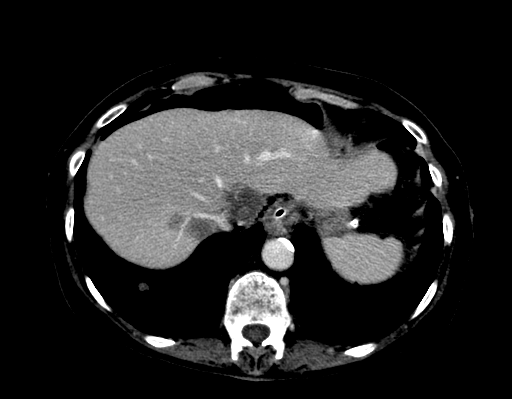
Portal venous CT of the liver, three planes through one lesion, narrow liver window (level 80, width 200 HU).
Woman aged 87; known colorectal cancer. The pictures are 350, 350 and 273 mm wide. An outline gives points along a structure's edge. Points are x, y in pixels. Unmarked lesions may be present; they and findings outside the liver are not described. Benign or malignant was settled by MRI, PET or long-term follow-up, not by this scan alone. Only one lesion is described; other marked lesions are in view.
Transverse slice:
There is a round hypoattenuating focal lesion in the liver, subcapsular, measuring about 16 x 14 mm. Its attenuation is about 50 HU; the background liver is about 95 HU. Its outline runs through (194, 218) (206, 219) (210, 223) (210, 229) (206, 236) (195, 238) (188, 233) (188, 224) (191, 219).
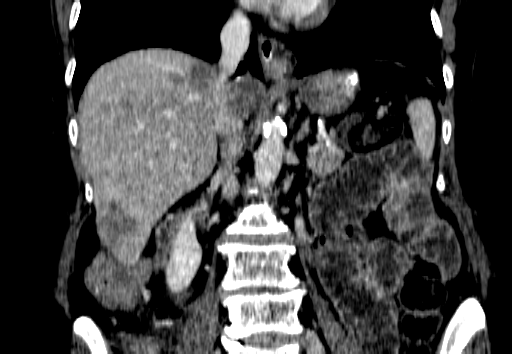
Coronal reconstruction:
21 x 16 mm. Its edge follows (193, 61) (203, 61) (203, 63) (207, 64) (209, 67) (209, 84) (208, 87) (204, 87) (203, 90) (196, 90) (195, 87) (191, 87) (188, 78) (188, 70).
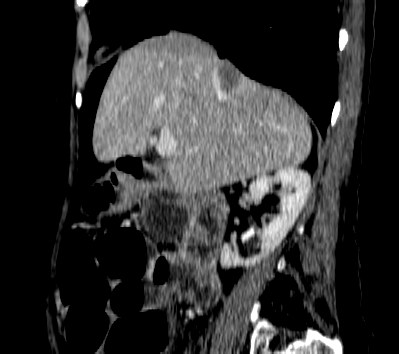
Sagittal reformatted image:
21 x 14 mm. Its outline runs through (222, 61) (230, 61) (231, 64) (234, 64) (235, 69) (240, 76) (235, 87) (231, 87) (230, 90) (225, 90) (225, 88) (222, 87) (221, 79) (218, 75) (218, 70).
Conclusion: The lesion has a longest axial diameter of 16 mm over all slices and a craniocaudal extent of 20 mm; its volume is about 2.4 mL.
Outcome: It proved malignant.